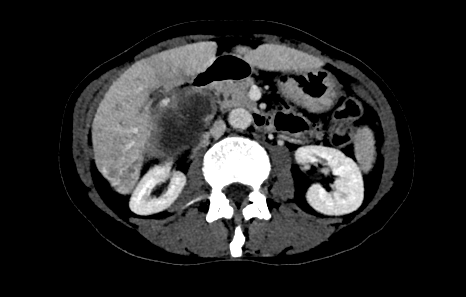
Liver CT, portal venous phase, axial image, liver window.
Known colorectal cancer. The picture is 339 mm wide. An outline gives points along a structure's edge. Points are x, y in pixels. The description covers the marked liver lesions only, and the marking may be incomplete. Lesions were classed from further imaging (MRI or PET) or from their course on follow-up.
Liver: This slice shows a heterogeneous lesion of about 61 by 37 mm in the liver. This is a slice through the inferior margin of the lesion. It measures mostly 30 to 65 HU, relative to about 100 HU in the adjacent liver. Its attenuation is lowest at the center. Its edge follows 203,87 209,87 215,92 218,96 218,102 215,112 205,124 205,128 199,138 186,149 173,154 157,151 152,143 151,133 159,119 158,109 166,106 170,102 170,96 186,91 200,90.
Summary: Heterogeneous lesion of 61 mm in the liver.
Outcome: It was classed as malignant on MRI, PET or follow-up.